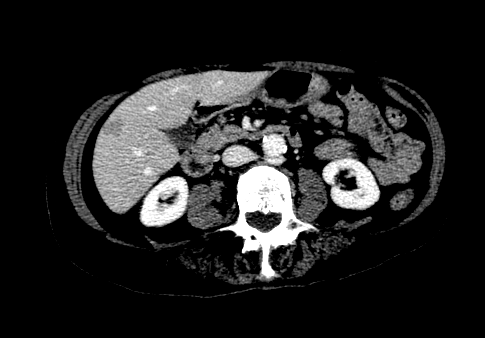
Portal venous liver CT, axial, coronal and sagittal views through a lesion, liver window.
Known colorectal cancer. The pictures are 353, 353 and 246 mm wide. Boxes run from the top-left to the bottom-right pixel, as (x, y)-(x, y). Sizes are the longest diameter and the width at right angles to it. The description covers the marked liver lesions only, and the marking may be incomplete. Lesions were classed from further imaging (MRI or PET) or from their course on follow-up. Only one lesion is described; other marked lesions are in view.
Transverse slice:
There is an ovoid mildly hypoattenuating focal lesion in the right liver lobe, measuring about 15 x 11 mm. It has about 20 HU lower attenuation than the background liver (85 versus 105 HU). Location on the image: (104, 120)-(122, 135).
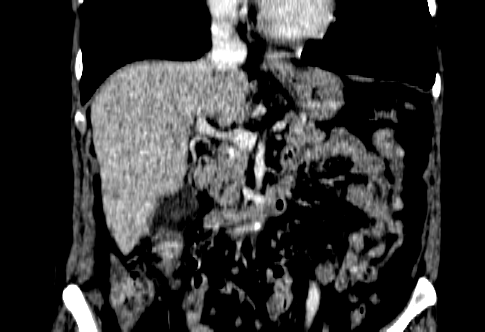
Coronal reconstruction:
14 x 12 mm. Location on the image: (106, 181)-(122, 199).
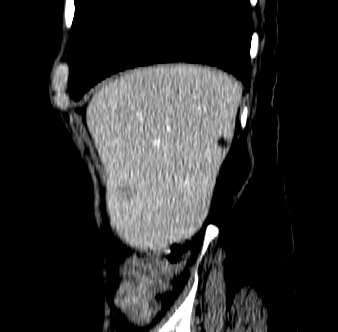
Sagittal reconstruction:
14 x 11 mm. Position: (119, 181)-(135, 199).
Conclusion: The lesion has a longest axial diameter of 15 mm over all slices and a craniocaudal extent of 14 mm; its volume is about 0.93 mL.
Outcome: On further imaging or long-term follow-up, it proved malignant.